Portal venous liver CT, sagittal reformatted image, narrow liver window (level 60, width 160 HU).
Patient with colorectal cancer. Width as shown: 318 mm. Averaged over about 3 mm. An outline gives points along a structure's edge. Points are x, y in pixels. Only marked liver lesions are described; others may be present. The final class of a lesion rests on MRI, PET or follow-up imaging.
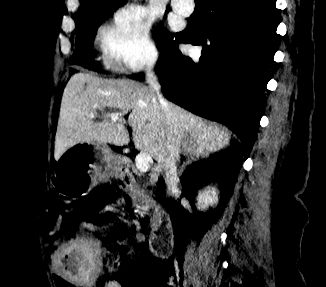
{"findings": "An ovoid hypoattenuating lesion is seen in the liver; it measures about 3.0 x 2.0 cm on this plane.", "appearance": "It has about 20 HU lower attenuation than the background liver (65 versus 85 HU).", "position": "Its outline runs through (184, 128) (194, 128) (197, 137) (198, 145) (196, 147) (195, 154) (192, 155) (191, 157) (188, 157) (184, 153) (177, 136) (177, 134) (179, 134) (180, 132) (183, 131).", "impression": "Ovoid hypoattenuating lesion in the liver, 3.0 cm on this plane.", "outcome": "MRI, PET or follow-up imaging showed it to be benign."}